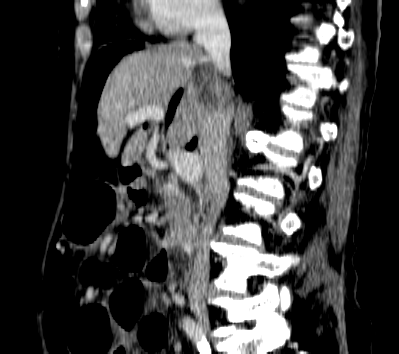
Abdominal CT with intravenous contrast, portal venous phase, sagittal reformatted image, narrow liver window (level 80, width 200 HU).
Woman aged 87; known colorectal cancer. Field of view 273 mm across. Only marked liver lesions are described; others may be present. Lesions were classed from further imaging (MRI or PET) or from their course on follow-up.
Heterogeneous mass in the liver, about 32 by 19 mm. Most of it measures between 45 and 75 HU, relative to about 90 HU in the background liver. It was classed as malignant.